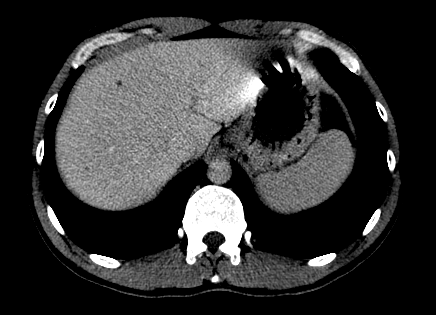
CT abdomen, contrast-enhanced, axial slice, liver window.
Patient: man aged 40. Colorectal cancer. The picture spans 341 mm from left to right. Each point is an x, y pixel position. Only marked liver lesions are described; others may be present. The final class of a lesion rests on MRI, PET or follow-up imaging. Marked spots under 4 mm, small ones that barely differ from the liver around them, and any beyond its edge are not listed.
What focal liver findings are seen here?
This slice shows a hypoattenuating lesion of about 7 mm in the liver.
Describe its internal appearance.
It is under 1 cm, too small to characterize on CT.
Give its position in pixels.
Location on the image: (118, 82).
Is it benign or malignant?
It was classed as benign on MRI, PET or follow-up.